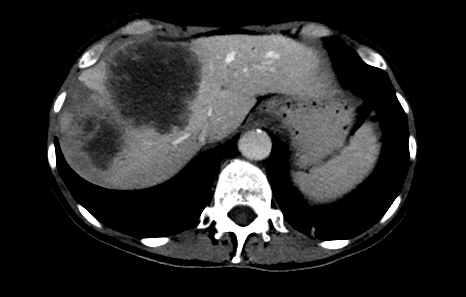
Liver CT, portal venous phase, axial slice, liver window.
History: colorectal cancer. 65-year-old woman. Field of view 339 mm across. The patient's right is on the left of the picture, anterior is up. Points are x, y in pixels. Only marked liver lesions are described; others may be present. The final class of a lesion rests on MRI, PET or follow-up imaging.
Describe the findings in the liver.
This slice shows two marked areas that are joined on neighboring slices.
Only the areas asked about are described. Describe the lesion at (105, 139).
Hypoattenuating lesion in the right lobe, about 34 by 28 mm. It measures about 30 HU relative to about 75 HU in the adjacent liver. It was classed as malignant.
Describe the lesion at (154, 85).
Round heterogeneous mass in the liver, about 73 by 72 mm. Most of it measures between 20 and 45 HU, relative to about 105 HU in the background liver. It was classed as malignant.